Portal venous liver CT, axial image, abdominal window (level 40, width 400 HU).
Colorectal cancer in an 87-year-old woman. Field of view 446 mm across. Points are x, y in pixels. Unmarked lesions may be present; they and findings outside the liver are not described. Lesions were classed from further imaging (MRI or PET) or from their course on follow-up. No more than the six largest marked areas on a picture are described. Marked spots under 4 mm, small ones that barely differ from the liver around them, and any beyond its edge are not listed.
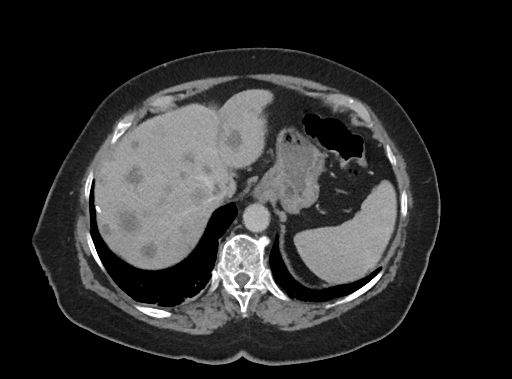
FINDINGS: Numerous liver lesions are marked on this slice. (1) 2.9 x 1.8 cm heterogeneous lesion in the left lobe, at (233, 139). (2) 2.2 x 1.8 cm hypoattenuating lesion in the right hepatic lobe, about 35 HU, at (129, 223). (3) 1.7 x 1.4 cm hypoattenuating focal lesion in the right liver lobe, about 35 HU, at (134, 177). (4) 1.4 x 1.2 cm round hypoattenuating focal lesion in the right hepatic lobe, about 30 HU, at (150, 250). (5) Hypoattenuating lesion, 1.3 x 1.0 cm, about 55 HU, in the liver, at (198, 195). (6) Hypoattenuating focal lesion, 1.3 x 1.0 cm, about 50 HU, in the liver, at (190, 158). Lesion 1 measures mostly 35 to 65 HU, relative to about 85 HU in the background liver.
Impression: Multiple liver lesions in both lobes, up to 2.9 cm here.
Outcome: On further imaging or long-term follow-up, those listed proved malignant.